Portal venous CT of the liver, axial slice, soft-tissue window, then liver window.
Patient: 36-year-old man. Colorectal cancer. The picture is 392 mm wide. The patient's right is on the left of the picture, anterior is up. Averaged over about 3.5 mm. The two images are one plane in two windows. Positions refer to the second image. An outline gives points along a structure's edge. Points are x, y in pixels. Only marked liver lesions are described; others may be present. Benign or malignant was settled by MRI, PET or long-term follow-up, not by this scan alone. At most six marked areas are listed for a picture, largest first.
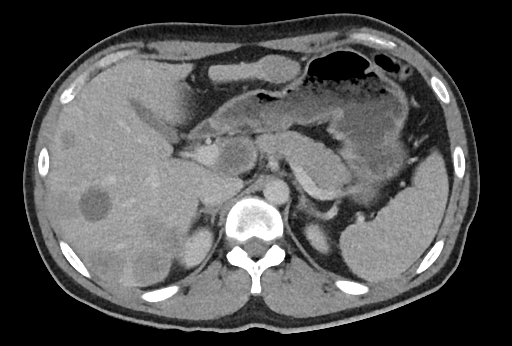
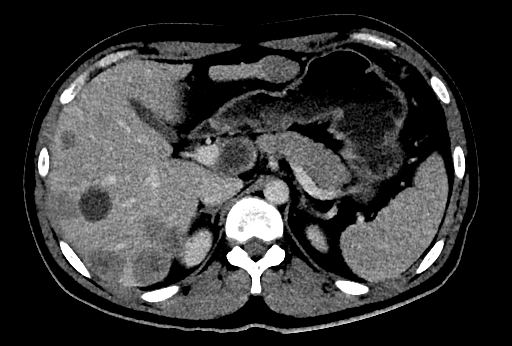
{"findings": "Seven marked areas are seen in the liver on this slice. Some of them join outside this slice. (1) 27 x 26 mm rounded hypoattenuating focal lesion in the right liver lobe, outline 93,187 100,188 106,191 109,194 111,201 111,207 108,213 105,217 99,220 87,219 84,215 81,214 78,209 78,202 81,196. (2) Ovoid hypoattenuating focal lesion, 29 x 21 mm, in the right lobe, posteriorly, outline 97,248 101,248 103,251 113,252 123,259 123,266 116,276 94,273 91,269 88,257 89,254. (3) 27 x 23 mm hypoattenuating lesion in the right hepatic lobe, posteriorly, outline 143,251 155,251 159,253 163,257 166,264 164,270 161,273 156,274 144,281 139,281 135,277 134,262 138,255. (4) 34 x 20 mm hypoattenuating mass in the right lobe, posteriorly, outline 147,218 157,218 165,224 165,232 163,235 165,237 171,230 176,229 181,236 179,246 171,251 166,251 166,248 168,246 167,244 160,241 149,240 145,235 144,231 145,220. (5) Rounded hypoattenuating focal lesion, 23 x 22 mm, in the liver, outline 235,143 245,145 248,148 250,154 250,161 247,165 239,169 230,169 229,171 224,171 222,168 226,165 225,148 226,146. (6) Ovoid mildly hypoattenuating focal lesion, 22 x 16 mm, in the right liver lobe, outline 61,193 66,193 68,197 72,200 76,209 76,214 74,217 62,218 56,214 53,204 53,197.", "appearance": "Area 1's attenuation is about 25 HU; the background liver is about 90 HU. Its margin is well defined.", "impression": "Multiple liver lesions, up to 34 mm here. All are hypoattenuating to the liver.", "outcome": "All of them proved malignant."}